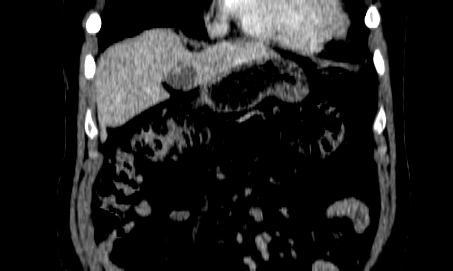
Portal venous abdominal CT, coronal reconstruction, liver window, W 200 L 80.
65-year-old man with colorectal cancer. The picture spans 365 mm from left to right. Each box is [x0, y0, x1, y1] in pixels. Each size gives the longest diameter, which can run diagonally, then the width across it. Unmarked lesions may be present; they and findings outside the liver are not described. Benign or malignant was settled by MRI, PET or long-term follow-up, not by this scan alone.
Liver: This plane shows a hypoattenuating lesion of about 27 by 22 mm in the liver, subcapsular. Its attenuation is about 50 HU; the background liver is about 95 HU. Position: [166, 62, 198, 88].
Impression: Hypoattenuating lesion in the liver, up to 27 mm here.
Result of further work-up: It proved benign.